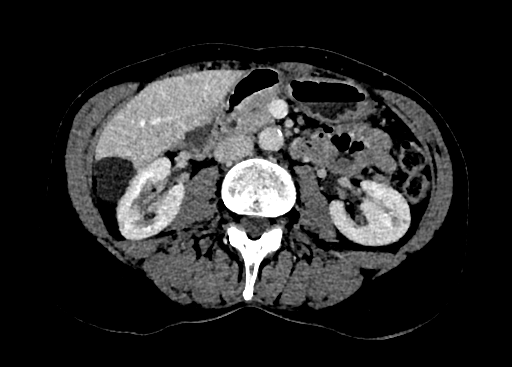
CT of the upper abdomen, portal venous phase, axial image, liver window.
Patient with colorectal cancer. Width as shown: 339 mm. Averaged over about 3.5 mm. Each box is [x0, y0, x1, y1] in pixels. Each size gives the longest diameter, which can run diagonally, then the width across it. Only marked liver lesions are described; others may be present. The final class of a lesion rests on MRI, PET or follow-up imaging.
- Findings: There is a markedly hypoattenuating lesion in the right hepatic lobe, inferiorly, subcapsular, measuring about 32 by 26 mm.
- Appearance: Its attenuation is about 10 HU; the background liver is about 115 HU.
- Position: [96, 157, 136, 199].
- Impression: Markedly hypoattenuating lesion in the right hepatic lobe, 32 mm on this slice.
- Outcome: Benign.